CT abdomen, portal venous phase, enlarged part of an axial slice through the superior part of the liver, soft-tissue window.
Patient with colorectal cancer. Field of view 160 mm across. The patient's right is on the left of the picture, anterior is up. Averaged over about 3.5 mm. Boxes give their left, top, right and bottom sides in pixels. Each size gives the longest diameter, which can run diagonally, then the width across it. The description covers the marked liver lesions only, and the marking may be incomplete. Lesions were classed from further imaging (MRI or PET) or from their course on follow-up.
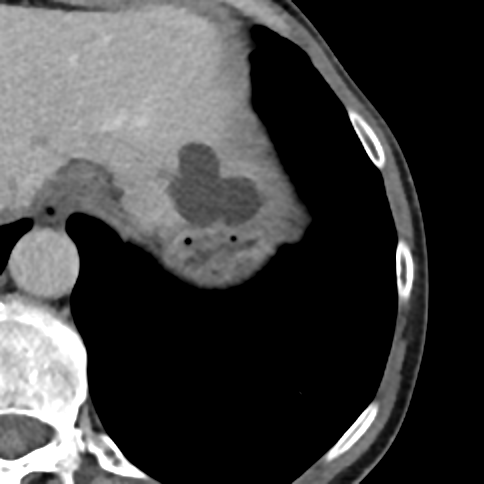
FINDINGS: There is a markedly hypoattenuating lesion mostly in the left hepatic lobe, measuring about 33 by 25 mm. It measures about -5 HU relative to about 100 HU in the adjacent liver. Its bounding box is left=166, top=140, right=259, bottom=229.
Conclusion: Markedly hypoattenuating lesion mostly in the left hepatic lobe, 33 mm on this slice.
Outcome: On further imaging or long-term follow-up, it proved benign.